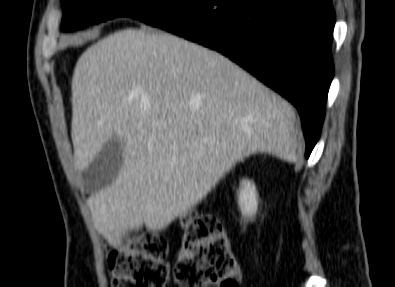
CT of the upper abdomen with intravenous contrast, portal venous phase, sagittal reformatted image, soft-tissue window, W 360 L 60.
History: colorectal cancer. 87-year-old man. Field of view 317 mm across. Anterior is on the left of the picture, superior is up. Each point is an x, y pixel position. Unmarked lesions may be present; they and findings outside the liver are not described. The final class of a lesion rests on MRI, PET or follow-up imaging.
No liver lesion is outlined on this plane. Liver attenuation is about 90 HU.